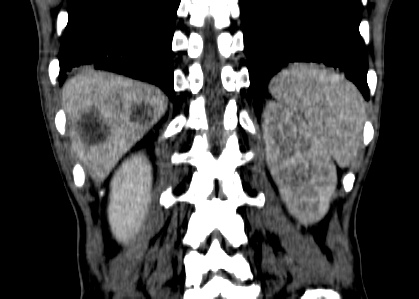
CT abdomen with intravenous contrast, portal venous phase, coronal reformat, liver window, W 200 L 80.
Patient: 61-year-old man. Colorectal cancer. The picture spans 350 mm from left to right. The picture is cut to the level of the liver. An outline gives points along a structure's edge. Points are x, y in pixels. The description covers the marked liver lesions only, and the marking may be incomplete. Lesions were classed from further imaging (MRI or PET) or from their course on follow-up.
FINDINGS: Two marked liver lesions are seen on this plane. (1) Hypoattenuating lesion, 35 x 30 mm, in the right hepatic lobe, outline 91,105 96,105 96,107 101,112 102,116 106,120 109,127 107,140 103,140 102,143 95,143 94,145 88,145 87,143 85,143 84,140 81,140 75,126 75,122 80,116 81,112 84,112 85,110 90,108. (2) Round hypoattenuating focal lesion, 20 x 18 mm, about 35 HU, in the right hepatic lobe, outline 136,103 147,103 148,105 151,105 152,108 151,121 149,121 148,123 139,123 135,119 130,119 130,110 132,105 135,105. Lesion 1's attenuation is about 30 HU; the background liver is about 90 HU.
Summary: Two liver lesions in the right lobe, the larger 35 mm on this plane.
Result of further work-up: Both were malignant.